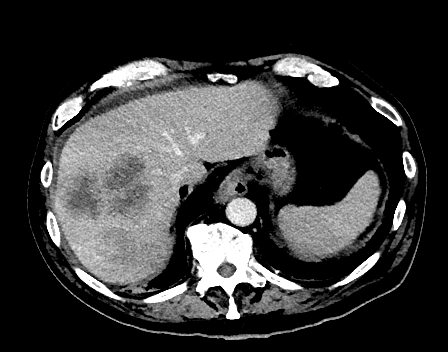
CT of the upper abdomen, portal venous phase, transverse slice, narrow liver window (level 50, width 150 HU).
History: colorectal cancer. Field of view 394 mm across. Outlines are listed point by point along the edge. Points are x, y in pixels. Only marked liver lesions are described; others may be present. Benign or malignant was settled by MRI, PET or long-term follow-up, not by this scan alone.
Four marked areas of partly confluent liver lesions are seen on this slice. (1) 56 x 37 mm mildly hypoattenuating mass lesion in the right hepatic lobe, posteriorly, outline 112,226 124,226 131,238 137,244 151,245 158,242 162,242 164,248 159,258 154,263 153,266 130,269 127,267 123,267 107,262 105,259 105,254 107,252 107,245 102,240 102,238 107,230. (2) Hypoattenuating lesion, 45 x 36 mm, in the right liver lobe, outline 91,171 94,171 97,176 101,200 99,214 94,220 87,215 74,217 65,211 63,207 63,196 70,184 79,175. (3) Hypoattenuating mass, 46 x 26 mm, in the right hepatic lobe, outline 142,182 145,182 150,185 150,188 147,191 150,200 148,204 140,211 139,214 132,217 124,217 118,215 112,216 108,214 107,208 111,201 118,194 122,194 130,187. (4) Oval hypoattenuating mass lesion, 39 x 26 mm, in the right liver lobe, outline 127,154 131,154 138,158 144,166 140,175 131,184 121,189 107,188 104,182 106,174 117,160. Area 1's attenuation is about 60 HU; the background liver is about 70 HU. All of them were classed as malignant.